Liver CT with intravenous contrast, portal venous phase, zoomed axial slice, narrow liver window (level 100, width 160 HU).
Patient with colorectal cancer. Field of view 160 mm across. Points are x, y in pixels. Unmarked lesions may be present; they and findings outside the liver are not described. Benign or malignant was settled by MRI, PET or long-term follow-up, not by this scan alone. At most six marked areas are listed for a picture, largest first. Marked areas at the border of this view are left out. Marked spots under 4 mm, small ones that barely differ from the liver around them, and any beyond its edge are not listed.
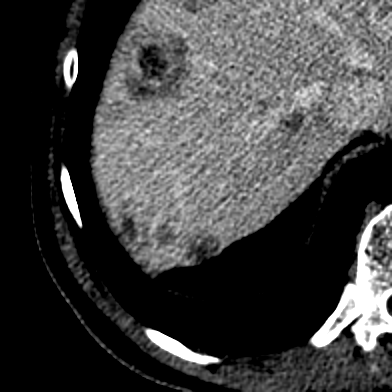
At least five marked liver lesions are seen on this slice. (1) 3.1 x 2.4 cm heterogeneous mass in the right lobe, at (162, 69). (2) Rounded hypoattenuating lesion, 1.4 x 1.2 cm, about 50 HU, in the right hepatic lobe, subcapsular, at (204, 251). (3) Ovoid hypoattenuating lesion, 1.1 x 0.8 cm, about 60 HU, in the liver, with the slice passing through its superior margin, at (292, 124). (4) 1.0 x 0.8 cm hypoattenuating focal lesion in the right hepatic lobe, subcapsular, about 50 HU, with the slice passing through its superior margin, at (127, 230). (5) Hypoattenuating lesion, 0.8 cm, in the right liver lobe, at (165, 237). Lesion 5 is under 1 cm, too small to characterize on CT. Most of lesion 1 measures between 40 and 80 HU, relative to about 105 HU in the background liver. On further imaging or long-term follow-up, all of them proved benign.